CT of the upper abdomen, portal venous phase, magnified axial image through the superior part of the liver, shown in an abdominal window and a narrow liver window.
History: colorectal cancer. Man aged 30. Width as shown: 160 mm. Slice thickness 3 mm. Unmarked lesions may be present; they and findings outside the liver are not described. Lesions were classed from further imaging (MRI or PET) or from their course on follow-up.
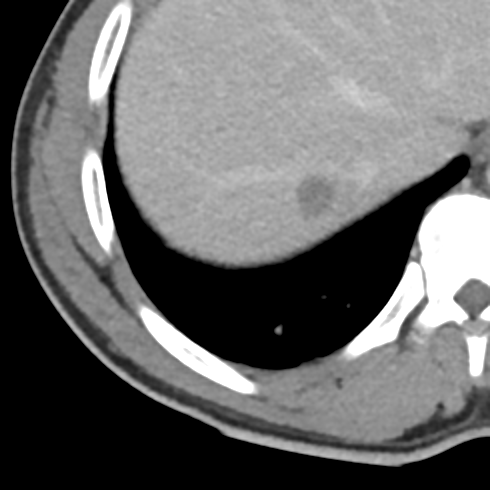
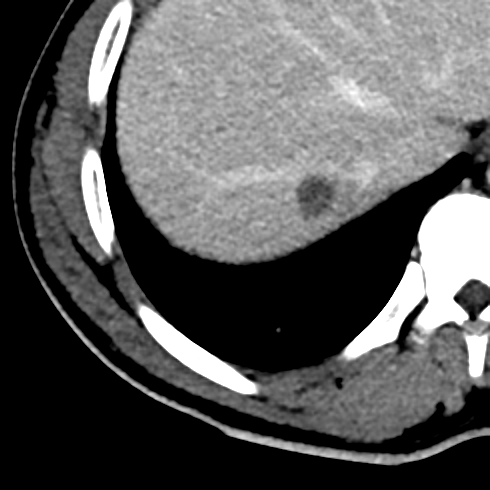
- Findings: This slice shows a round hypoattenuating focal lesion of about 15 x 14 mm in the right liver lobe.
- Appearance: It measures about 50 HU relative to about 100 HU in the background liver.
- Impression: Round hypoattenuating focal lesion in the right liver lobe, 15 mm on this slice.
- Outcome: On further imaging or long-term follow-up, it proved benign.